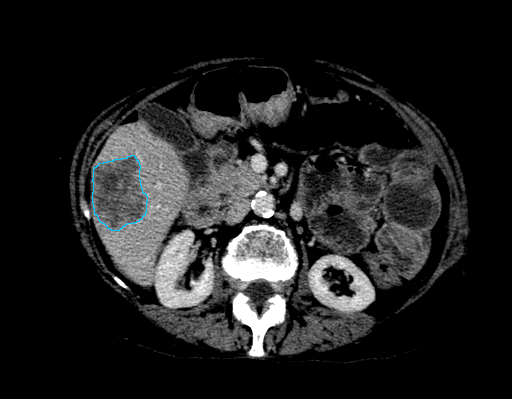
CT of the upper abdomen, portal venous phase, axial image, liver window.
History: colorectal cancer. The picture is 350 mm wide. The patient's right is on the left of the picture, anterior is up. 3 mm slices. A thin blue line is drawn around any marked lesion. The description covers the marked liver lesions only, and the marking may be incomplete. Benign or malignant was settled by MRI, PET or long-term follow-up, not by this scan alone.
There is a heterogeneous lesion in the right liver lobe, measuring about 53 by 42 mm. Its attenuation varies from about 40 to 60 HU, relative to about 95 HU in the background liver. It proved malignant.